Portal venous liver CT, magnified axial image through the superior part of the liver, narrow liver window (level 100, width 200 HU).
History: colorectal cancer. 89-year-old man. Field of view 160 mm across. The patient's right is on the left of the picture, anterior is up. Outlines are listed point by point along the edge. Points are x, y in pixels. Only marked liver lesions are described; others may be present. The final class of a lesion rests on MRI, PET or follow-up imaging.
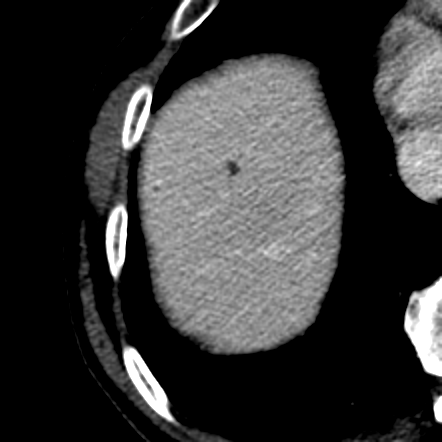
Findings: Hypoattenuating lesion in the right lobe, about 0.7 cm. It is under 1 cm, too small to characterize on CT. Its edge follows 230,160 239,162 241,166 241,173 237,177 230,177 226,171 226,164.
Summary: Hypoattenuating lesion in the right lobe, 0.7 cm on this slice.
Outcome: MRI, PET or follow-up imaging showed it to be benign.